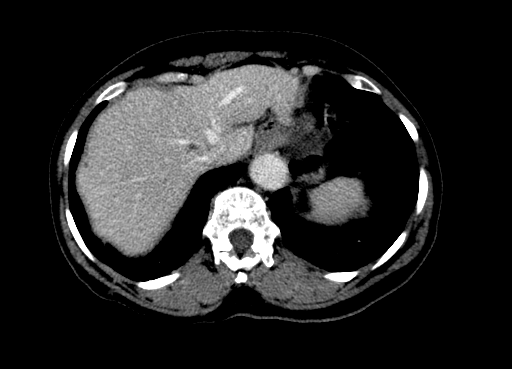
Abdominal CT with intravenous contrast, portal venous phase, axial image, narrow liver window (level 80, width 200 HU).
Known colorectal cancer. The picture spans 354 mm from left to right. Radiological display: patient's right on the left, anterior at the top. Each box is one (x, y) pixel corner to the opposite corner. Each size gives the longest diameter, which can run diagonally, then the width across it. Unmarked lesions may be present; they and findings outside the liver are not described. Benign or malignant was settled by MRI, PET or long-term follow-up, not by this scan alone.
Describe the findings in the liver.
Two marked liver lesions are seen on this slice.
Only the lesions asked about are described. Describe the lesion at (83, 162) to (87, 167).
Hypoattenuating lesion in the right liver lobe, about 4 mm. It is under 1 cm, too small to characterize on CT. On further imaging or long-term follow-up, it proved benign.
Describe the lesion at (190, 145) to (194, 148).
Hypoattenuating focal lesion in the liver, about 4 mm. This slice passes through the inferior margin of the lesion. It proved benign.